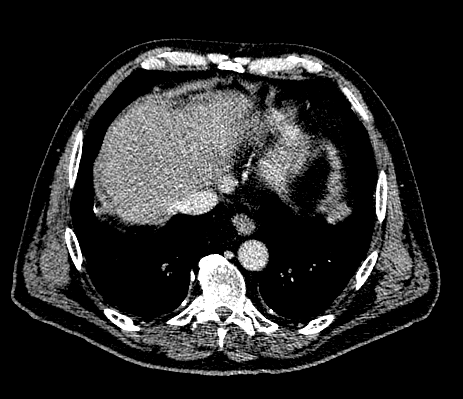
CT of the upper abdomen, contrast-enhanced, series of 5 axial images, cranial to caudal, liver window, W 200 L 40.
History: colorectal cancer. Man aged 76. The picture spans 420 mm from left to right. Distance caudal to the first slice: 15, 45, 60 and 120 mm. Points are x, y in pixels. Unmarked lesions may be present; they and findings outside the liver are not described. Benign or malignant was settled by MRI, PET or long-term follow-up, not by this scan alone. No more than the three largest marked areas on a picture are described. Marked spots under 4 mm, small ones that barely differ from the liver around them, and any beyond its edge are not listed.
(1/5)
No liver lesion was outlined on this slice.
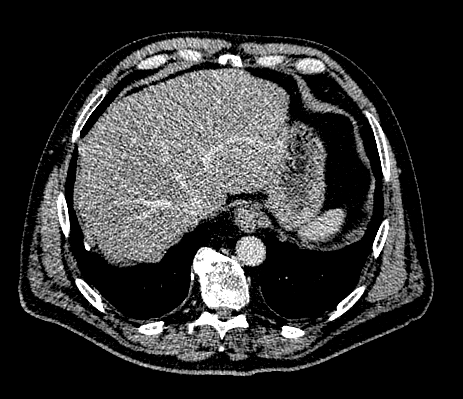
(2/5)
No liver lesion is outlined on this slice.
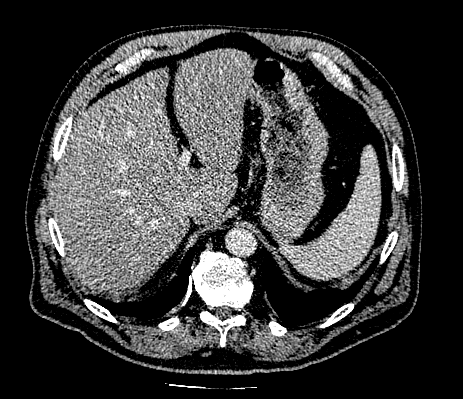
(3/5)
No focal lesion was marked in the liver shown.
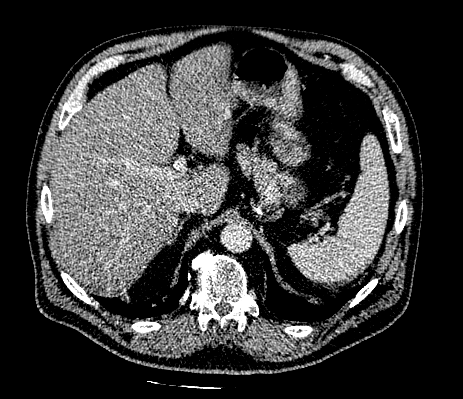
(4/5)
No liver lesion was outlined on this slice.
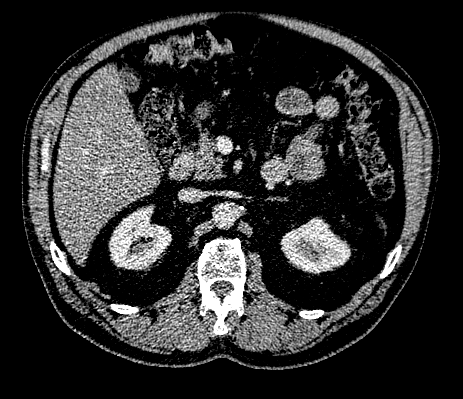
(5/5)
No liver lesion is outlined on this slice.
Impression: No focal liver lesion, benign or malignant, was marked in this scan.